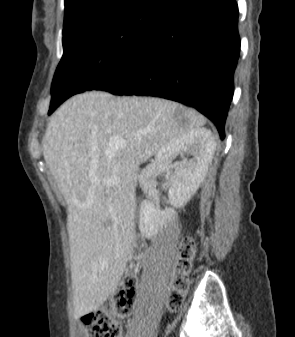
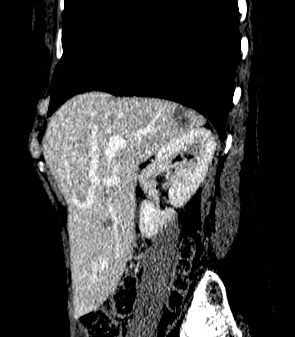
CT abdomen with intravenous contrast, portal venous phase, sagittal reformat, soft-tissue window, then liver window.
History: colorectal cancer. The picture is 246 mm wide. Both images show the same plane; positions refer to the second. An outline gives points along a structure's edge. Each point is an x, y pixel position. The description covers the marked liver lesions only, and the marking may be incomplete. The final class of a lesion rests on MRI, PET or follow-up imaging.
- Findings: Two marked liver lesions are seen on this plane. (1) Oval hypoattenuating lesion, 20 by 13 mm, in the right lobe, subcapsular, with the plane passing through its left margin, outline 176,106 182,106 183,108 187,109 187,112 191,119 190,125 182,126 179,125 178,122 176,121 173,115. (2) Hypoattenuating lesion, 10 by 9 mm, in the liver, outline 108,216 111,217 112,219 111,226 103,226 102,221 105,217.
- Appearance: Lesion 1 measures about 55 HU relative to about 100 HU in the background liver.
- Impression: Two liver lesions, the larger 20 mm on this plane.
- Outcome: MRI, PET or follow-up imaging showed both to be malignant.